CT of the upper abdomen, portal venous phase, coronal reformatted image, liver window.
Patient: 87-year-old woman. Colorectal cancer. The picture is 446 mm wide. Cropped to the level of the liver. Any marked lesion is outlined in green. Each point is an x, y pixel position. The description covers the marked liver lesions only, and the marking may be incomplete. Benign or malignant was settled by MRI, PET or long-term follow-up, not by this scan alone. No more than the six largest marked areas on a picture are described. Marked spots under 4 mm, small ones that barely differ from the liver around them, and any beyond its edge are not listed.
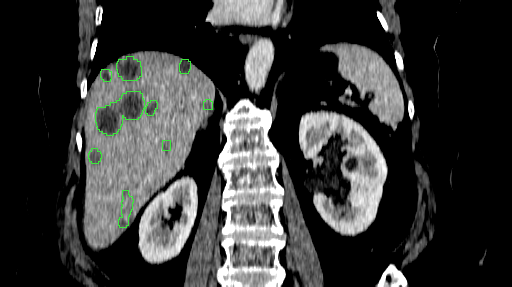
At least eight marked areas are seen in the liver on this plane. Areas 1 and 4 are parts of one outlined lesion. (1) Hypoattenuating mass, 49 x 29 mm, in the right lobe, at (109, 119). (2) 22 x 20 mm hypoattenuating focal lesion in the right hepatic lobe, about 30 HU, at (129, 69). (3) 32 x 11 mm nearly isoattenuating lesion in the right lobe, about 70 HU, at (127, 202). (4) Hypoattenuating lesion, 12 x 10 mm, about 50 HU, in the right liver lobe, at (94, 156). (5) 12 x 9 mm ovoid hypoattenuating focal lesion in the right liver lobe, subcapsular, about 25 HU, at (185, 65). (6) Hypoattenuating lesion, 14 x 8 mm, about 40 HU, in the right lobe, at (151, 106). Area 1's attenuation is about 30 HU; the background liver is about 80 HU. All of them proved to be malignant.